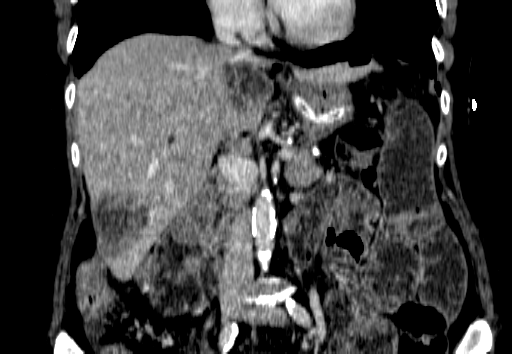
Abdominal CT with intravenous contrast, portal venous phase, coronal reformat, liver window.
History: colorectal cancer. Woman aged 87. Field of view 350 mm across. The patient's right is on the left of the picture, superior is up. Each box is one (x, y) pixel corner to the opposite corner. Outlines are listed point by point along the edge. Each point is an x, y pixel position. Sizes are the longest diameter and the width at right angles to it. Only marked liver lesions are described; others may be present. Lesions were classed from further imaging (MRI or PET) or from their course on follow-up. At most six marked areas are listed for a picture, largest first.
FINDINGS: Three marked liver lesions are seen on this plane. (1) Heterogeneous lesion, 47 by 39 mm, in the right lobe, subcapsular, outline 106,190 113,190 114,193 115,190 127,190 128,193 134,193 137,201 142,202 147,208 147,221 145,227 141,228 141,236 133,239 121,254 104,254 97,228 94,227 93,205 99,193 105,193. (2) 36 by 33 mm hypoattenuating lesion in the liver, about 40 HU, outline 230,61 250,61 258,70 264,70 271,82 269,96 265,96 257,104 252,104 251,107 246,107 245,110 238,110 232,104 230,88 225,75. (3) Hypoattenuating lesion, 5 mm, in the right liver lobe, within (168, 138) to (174, 142). Lesion 3 is too small to characterize. Lesion 1's attenuation varies from about 30 to 65 HU, relative to about 95 HU in the background liver.
IMPRESSION: Multiple liver lesions, up to 47 mm here.
Final class: Lesions 1 and 2 were malignant; lesion 3 was benign.